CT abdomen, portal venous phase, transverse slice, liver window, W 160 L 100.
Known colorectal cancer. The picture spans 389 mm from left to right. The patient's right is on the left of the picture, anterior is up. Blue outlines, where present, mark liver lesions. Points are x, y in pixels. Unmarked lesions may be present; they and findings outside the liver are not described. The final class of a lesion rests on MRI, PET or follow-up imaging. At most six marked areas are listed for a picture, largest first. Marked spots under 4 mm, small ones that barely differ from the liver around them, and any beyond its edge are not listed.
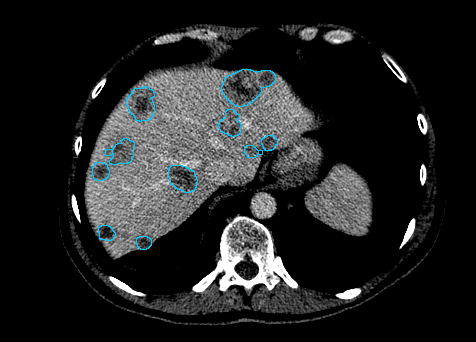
FINDINGS: At least ten marked areas are seen in the liver on this slice. Some of them join outside this slice. (1) 44 x 29 mm ovoid heterogeneous mass lesion in the left hepatic lobe, subcapsular, at (243, 87). (2) 28 x 23 mm heterogeneous lesion in the liver, mostly 50 to 90 HU, at (140, 104). (3) 26 x 19 mm oval hypoattenuating lesion in the liver, about 60 HU, at (183, 178). (4) 25 x 18 mm hypoattenuating focal lesion in the right hepatic lobe, about 80 HU, at (123, 153). (5) 21 x 16 mm heterogeneous focal lesion in the left hepatic lobe, mostly 60 to 95 HU, at (229, 125). (6) Rounded hypoattenuating lesion, 14 x 13 mm, about 65 HU, in the right liver lobe, at (100, 171). Most of area 1 measures between 45 and 85 HU, relative to about 100 HU in the background liver.
Impression: Multiple liver lesions in both lobes, up to 44 mm here.
Outcome: MRI, PET or follow-up imaging showed all of them to be benign.